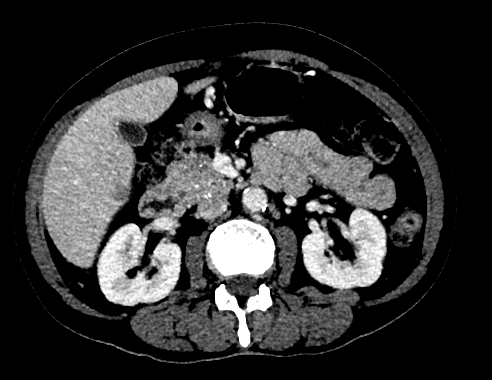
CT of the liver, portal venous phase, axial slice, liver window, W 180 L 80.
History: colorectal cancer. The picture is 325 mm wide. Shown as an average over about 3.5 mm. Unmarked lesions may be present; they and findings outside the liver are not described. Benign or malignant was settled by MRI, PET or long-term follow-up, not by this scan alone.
- Findings: A hypoattenuating lesion is seen in the right hepatic lobe, subcapsular; it measures about 1.6 x 1.3 cm on this slice. This is a slice through the inferior margin of the lesion.
- Appearance: Its attenuation is about 75 HU; the background liver is about 105 HU.
- Impression: Hypoattenuating lesion in the right hepatic lobe, 1.6 cm on this slice.
- Outcome: Malignant lesion.